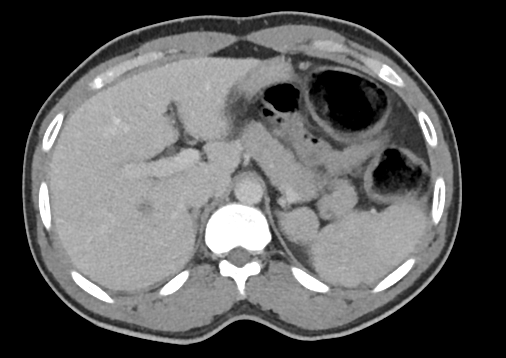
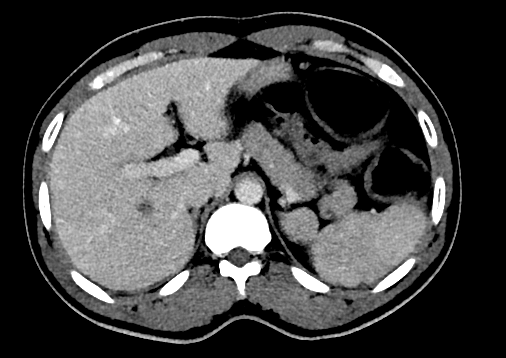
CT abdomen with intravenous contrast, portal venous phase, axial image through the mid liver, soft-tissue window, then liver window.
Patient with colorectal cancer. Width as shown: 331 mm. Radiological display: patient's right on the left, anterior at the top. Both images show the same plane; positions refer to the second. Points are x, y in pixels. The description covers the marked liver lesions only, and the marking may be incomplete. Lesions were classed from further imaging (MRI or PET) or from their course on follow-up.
- Findings: There is a round hypoattenuating lesion in the right hepatic lobe, measuring about 13 x 12 mm.
- Appearance: Its attenuation is about 65 HU; the background liver is about 105 HU.
- Position: It lies at (145, 207).
- Impression: Round hypoattenuating lesion of 13 mm in the right hepatic lobe.
- Outcome: It was classed as benign on MRI, PET or follow-up.